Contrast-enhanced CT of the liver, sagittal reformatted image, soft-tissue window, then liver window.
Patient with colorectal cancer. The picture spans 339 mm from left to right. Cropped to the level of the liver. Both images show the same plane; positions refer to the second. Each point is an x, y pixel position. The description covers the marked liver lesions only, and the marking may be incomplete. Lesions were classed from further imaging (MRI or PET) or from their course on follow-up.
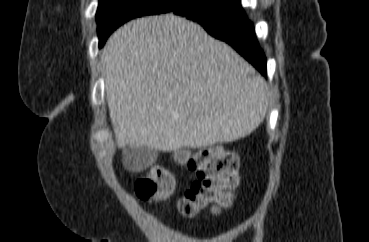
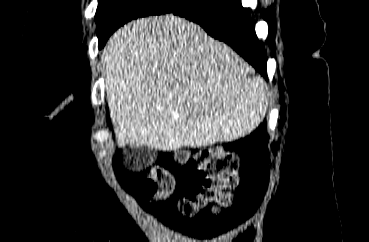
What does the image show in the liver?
There is an elongated hypoattenuating focal lesion in the right hepatic lobe, posteriorly, subcapsular, measuring about 11 x 4 mm.
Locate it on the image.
Position: (249, 75).
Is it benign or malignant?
It proved benign.